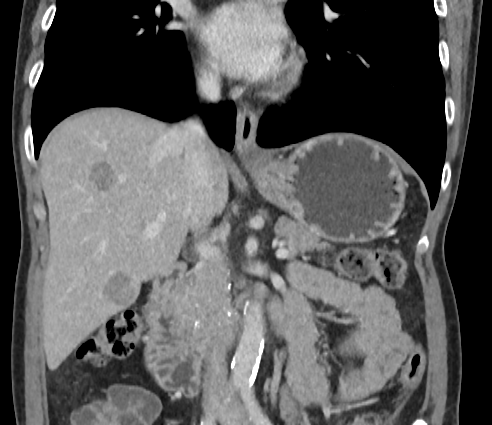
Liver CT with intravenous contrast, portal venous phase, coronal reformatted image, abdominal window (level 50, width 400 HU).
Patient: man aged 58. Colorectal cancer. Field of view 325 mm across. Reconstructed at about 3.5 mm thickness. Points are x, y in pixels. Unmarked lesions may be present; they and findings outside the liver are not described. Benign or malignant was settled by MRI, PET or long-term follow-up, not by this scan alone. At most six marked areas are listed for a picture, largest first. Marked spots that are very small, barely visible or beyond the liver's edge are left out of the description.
- Findings: This plane shows at least two marked liver lesions. (1) Hypoattenuating focal lesion, 2.5 x 2.4 cm, in the right liver lobe, subcapsular, at (120, 291). (2) Hypoattenuating focal lesion, 2.0 x 1.6 cm, in the right hepatic lobe, at (102, 174).
- Appearance: Lesion 1 has about 35 HU lower attenuation than the background liver (70 versus 105 HU).
- Impression: Multiple liver lesions in the right lobe, up to 2.5 cm here.
- Outcome: Both proved malignant.